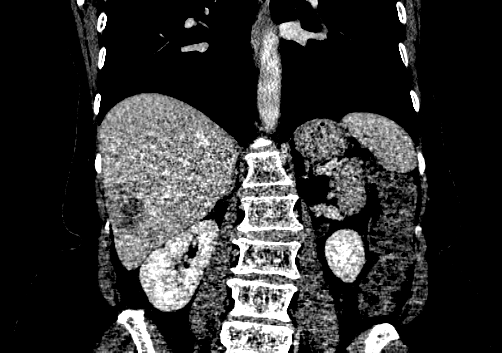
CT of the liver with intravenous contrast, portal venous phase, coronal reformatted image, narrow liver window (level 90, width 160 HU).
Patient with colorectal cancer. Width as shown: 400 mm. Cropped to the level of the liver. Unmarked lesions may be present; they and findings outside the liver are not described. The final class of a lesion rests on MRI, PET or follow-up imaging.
- Findings: There is a heterogeneous lesion in the right lobe, measuring about 41 by 28 mm.
- Appearance: Its attenuation varies from about 45 to 90 HU, relative to about 105 HU in the background liver.
- Impression: Heterogeneous lesion in the right lobe, up to 41 mm here.
- Outcome: It was classed as malignant on MRI, PET or follow-up.